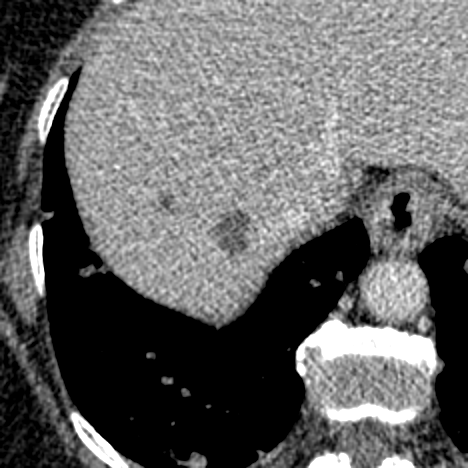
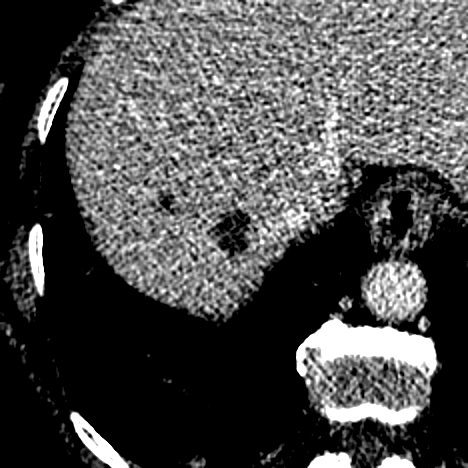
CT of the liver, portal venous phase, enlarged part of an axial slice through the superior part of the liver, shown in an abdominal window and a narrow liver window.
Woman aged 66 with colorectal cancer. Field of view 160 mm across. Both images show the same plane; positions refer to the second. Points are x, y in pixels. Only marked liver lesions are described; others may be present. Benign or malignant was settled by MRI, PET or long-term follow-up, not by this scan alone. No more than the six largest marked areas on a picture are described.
- Findings: Two marked liver lesions are seen on this slice. (1) Markedly hypoattenuating focal lesion, 1.6 x 1.2 cm, in the right hepatic lobe, at (231, 234). (2) Hypoattenuating lesion, 0.9 x 0.7 cm, in the right lobe, at (168, 199). Lesion 2 is too small to characterize on this CT alone.
- Appearance: Lesion 1 has about 80 HU lower attenuation than the background liver (15 versus 95 HU). Its margin is well defined.
- Impression: Two liver lesions in the right lobe, the larger 1.6 cm on this slice.
- Outcome: Both were classed as benign on MRI, PET or follow-up.